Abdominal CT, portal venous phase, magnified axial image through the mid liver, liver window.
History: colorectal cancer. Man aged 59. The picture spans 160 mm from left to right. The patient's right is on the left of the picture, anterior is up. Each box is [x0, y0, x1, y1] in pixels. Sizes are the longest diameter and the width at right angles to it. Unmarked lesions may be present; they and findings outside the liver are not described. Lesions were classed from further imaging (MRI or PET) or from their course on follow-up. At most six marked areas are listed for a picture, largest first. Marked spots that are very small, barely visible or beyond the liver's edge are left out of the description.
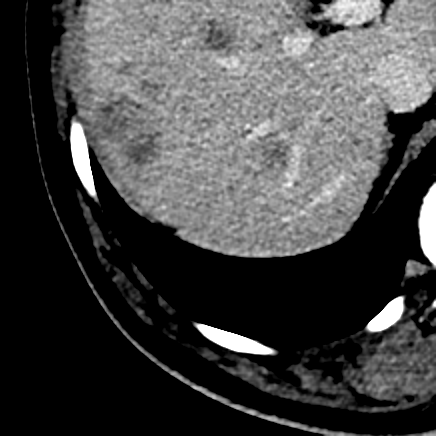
This slice shows at least four marked liver lesions. (1) 30 x 21 mm mildly hypoattenuating mass in the right liver lobe, posteriorly, within [96, 92, 161, 163]. (2) 14 x 10 mm ovoid hypoattenuating lesion in the right liver lobe, about 50 HU, within [208, 20, 237, 53]. (3) Oval hypoattenuating lesion, 14 x 9 mm, about 60 HU, in the right lobe, posteriorly, within [266, 132, 291, 169]. (4) Hypoattenuating lesion, 7 x 5 mm, in the right liver lobe, within [116, 62, 135, 75]. Lesion 4 is too small to characterize. Lesion 1 measures about 60 HU relative to about 80 HU in the background liver. All of them proved to be malignant.